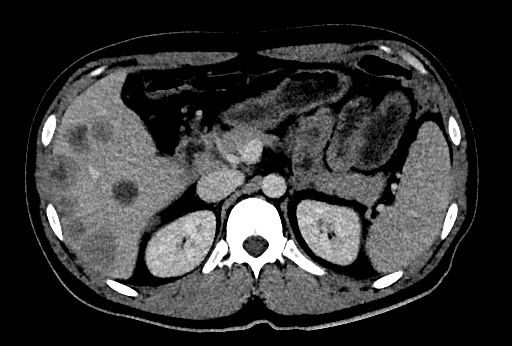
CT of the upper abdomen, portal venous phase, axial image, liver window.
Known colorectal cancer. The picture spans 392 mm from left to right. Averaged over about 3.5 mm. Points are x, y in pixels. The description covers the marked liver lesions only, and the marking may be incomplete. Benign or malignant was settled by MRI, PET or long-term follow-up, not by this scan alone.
Three marked areas are seen in the liver on this slice. Areas 1 and 2 are parts of one outlined lesion. (1) 98 by 32 mm irregularly shaped hypoattenuating lesion in the right lobe, at (99, 249). (2) Heterogeneous lesion, 36 by 23 mm, mostly 35 to 65 HU, in the right lobe, at (79, 137). (3) Rounded hypoattenuating focal lesion, 20 by 19 mm, in the right hepatic lobe, at (126, 193). Area 1's attenuation is about 60 HU; the background liver is about 80 HU. All of them proved to be malignant.